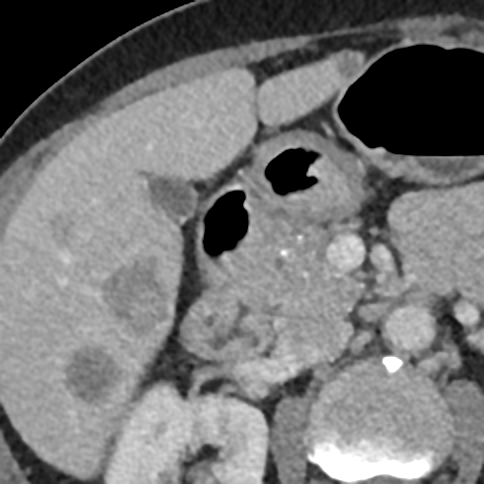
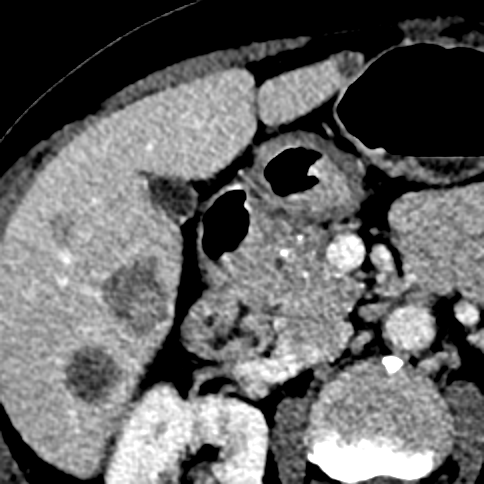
Portal venous abdominal CT, enlarged part of an axial slice, soft-tissue window, then liver window.
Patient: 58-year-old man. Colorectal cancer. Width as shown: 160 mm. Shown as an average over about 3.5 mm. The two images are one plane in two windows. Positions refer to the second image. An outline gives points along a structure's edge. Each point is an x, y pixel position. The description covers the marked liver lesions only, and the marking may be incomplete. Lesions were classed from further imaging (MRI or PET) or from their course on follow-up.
This slice shows four marked liver lesions. (1) 2.8 x 2.5 cm rounded heterogeneous lesion in the right lobe, outline 140,254 151,254 161,260 161,271 171,286 171,305 163,321 156,321 151,331 145,335 130,335 122,333 114,318 96,303 96,292 106,270 114,262 124,256. (2) Rounded hypoattenuating lesion, 2.2 x 2.1 cm, in the right hepatic lobe, outline 82,340 99,340 123,362 123,385 113,399 103,405 82,405 70,399 60,383 60,366 64,358. (3) 1.2 x 1.1 cm rounded hypoattenuating focal lesion in the right hepatic lobe, outline 58,208 63,208 64,212 79,220 79,235 69,243 60,243 48,237 50,214. (4) Hypoattenuating focal lesion, 0.9 cm, in the left liver lobe, subcapsular, outline 350,50 359,52 361,65 359,71 344,75 336,67 336,56. Lesion 4 is too small to characterize on this CT alone. Lesion 1 measures mostly 60 to 80 HU, relative to about 105 HU in the background liver. MRI, PET or follow-up imaging showed all of them to be malignant.